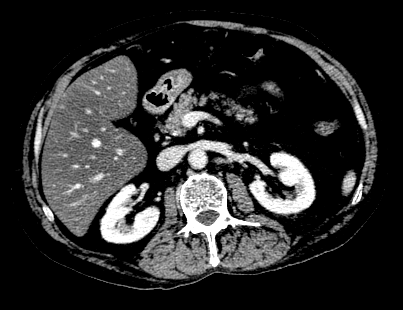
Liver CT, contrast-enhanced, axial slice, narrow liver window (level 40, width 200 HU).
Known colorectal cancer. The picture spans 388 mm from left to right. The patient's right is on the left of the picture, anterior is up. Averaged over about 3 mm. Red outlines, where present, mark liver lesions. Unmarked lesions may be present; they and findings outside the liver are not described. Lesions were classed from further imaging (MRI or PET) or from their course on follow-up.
{"findings": "No focal lesion was marked in the liver shown."}